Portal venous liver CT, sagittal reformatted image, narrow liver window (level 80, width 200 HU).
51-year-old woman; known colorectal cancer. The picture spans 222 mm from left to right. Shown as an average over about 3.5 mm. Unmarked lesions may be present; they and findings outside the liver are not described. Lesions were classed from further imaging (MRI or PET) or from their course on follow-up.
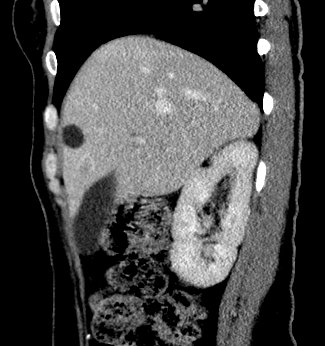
FINDINGS: There is a round markedly hypoattenuating focal lesion in the liver, measuring about 1.8 x 1.6 cm. It has about 90 HU lower attenuation than the background liver (15 versus 105 HU). Its margin is well defined.
Conclusion: Round markedly hypoattenuating focal lesion of 1.8 cm in the liver.
Final classification: Benign lesion.